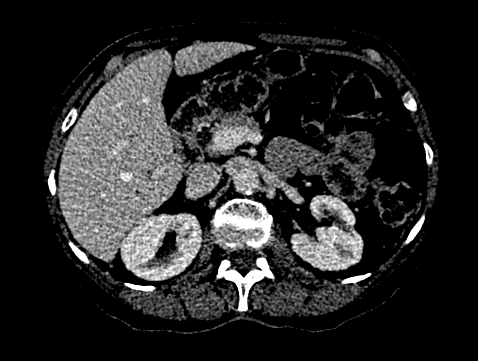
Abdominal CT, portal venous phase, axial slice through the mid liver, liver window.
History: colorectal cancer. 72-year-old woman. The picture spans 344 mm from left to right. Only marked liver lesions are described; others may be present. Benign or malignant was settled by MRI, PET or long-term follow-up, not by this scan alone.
Liver: No liver lesion is outlined on this slice. The liver measures about 110 HU.